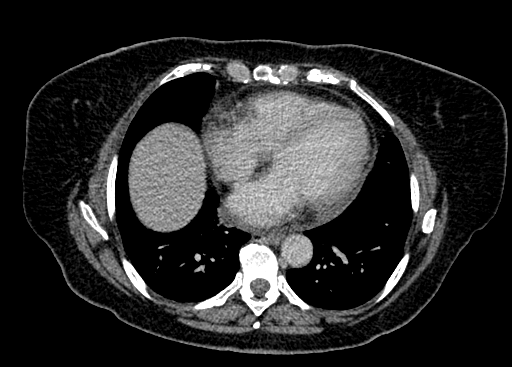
Liver CT, portal venous phase, series of 6 axial images, cranial to caudal, abdominal window (level 60, width 360 HU).
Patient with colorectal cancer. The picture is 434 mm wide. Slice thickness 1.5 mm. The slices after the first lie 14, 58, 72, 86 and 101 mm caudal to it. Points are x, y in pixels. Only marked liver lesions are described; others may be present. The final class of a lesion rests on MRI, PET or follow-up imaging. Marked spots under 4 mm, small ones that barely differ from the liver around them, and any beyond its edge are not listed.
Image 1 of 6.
No focal lesion was marked in the liver shown.
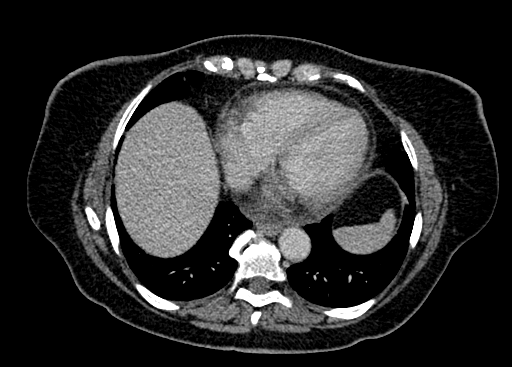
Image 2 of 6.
No liver lesion is outlined on this slice.
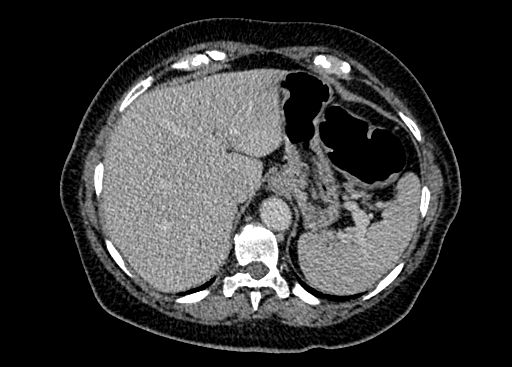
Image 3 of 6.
No focal lesion was marked in the liver shown.
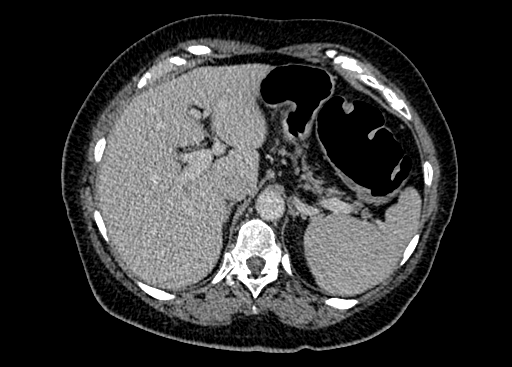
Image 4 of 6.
No liver lesion is outlined on this slice.
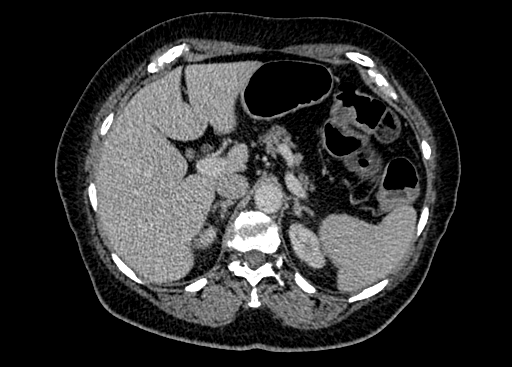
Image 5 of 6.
No focal lesion was marked in the liver shown.
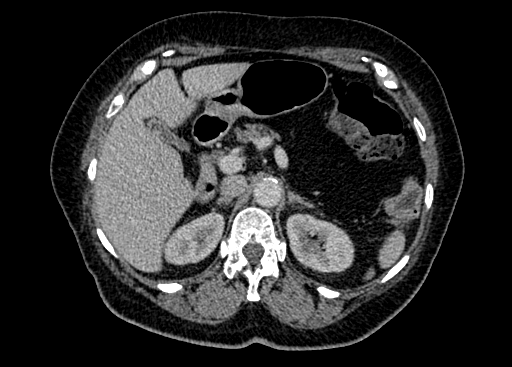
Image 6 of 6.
No focal lesion was marked in the liver shown.
Impression: No liver lesion was marked on any slice.